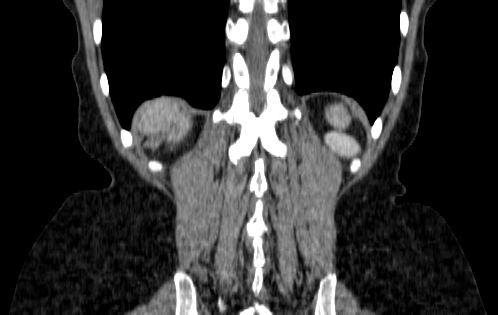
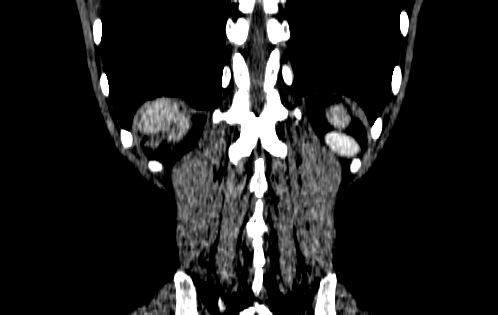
Portal venous CT of the liver, coronal reformat, shown in an abdominal window and a narrow liver window.
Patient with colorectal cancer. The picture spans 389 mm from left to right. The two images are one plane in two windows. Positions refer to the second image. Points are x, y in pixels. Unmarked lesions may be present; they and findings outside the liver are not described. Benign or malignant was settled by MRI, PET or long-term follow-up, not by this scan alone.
A hypoattenuating lesion is seen in the right hepatic lobe; it measures about 1.0 x 0.7 cm on this plane. It lies at (173, 126). It proved to be benign.